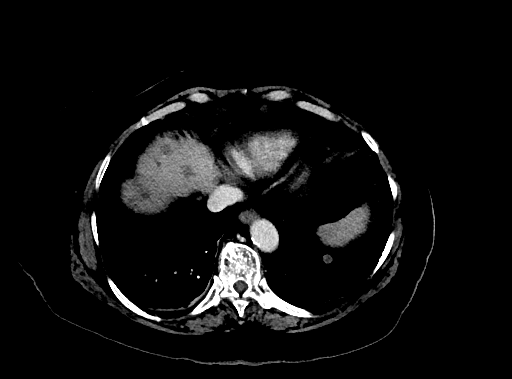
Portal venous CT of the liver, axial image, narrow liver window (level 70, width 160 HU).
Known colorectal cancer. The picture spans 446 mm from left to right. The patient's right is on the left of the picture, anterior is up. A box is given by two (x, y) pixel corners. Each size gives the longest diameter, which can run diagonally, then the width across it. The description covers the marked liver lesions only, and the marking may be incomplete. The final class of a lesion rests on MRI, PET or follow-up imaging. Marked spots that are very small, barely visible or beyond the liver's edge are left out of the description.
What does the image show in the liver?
This slice shows at least three marked liver lesions.
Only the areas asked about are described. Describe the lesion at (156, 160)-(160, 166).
Hypoattenuating focal lesion in the right hepatic lobe, about 6 x 4 mm. It is too small to characterize on this CT alone. On further imaging or long-term follow-up, it proved malignant.
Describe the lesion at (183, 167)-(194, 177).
Round hypoattenuating focal lesion in the liver, about 10 x 10 mm. It has about 25 HU lower attenuation than the background liver (50 versus 75 HU). It proved malignant.
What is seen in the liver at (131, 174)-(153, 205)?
Mildly hypoattenuating focal lesion in the right hepatic lobe, about 29 x 21 mm. It has about 15 HU lower attenuation than the adjacent liver (45 versus 60 HU). It was classed as malignant.